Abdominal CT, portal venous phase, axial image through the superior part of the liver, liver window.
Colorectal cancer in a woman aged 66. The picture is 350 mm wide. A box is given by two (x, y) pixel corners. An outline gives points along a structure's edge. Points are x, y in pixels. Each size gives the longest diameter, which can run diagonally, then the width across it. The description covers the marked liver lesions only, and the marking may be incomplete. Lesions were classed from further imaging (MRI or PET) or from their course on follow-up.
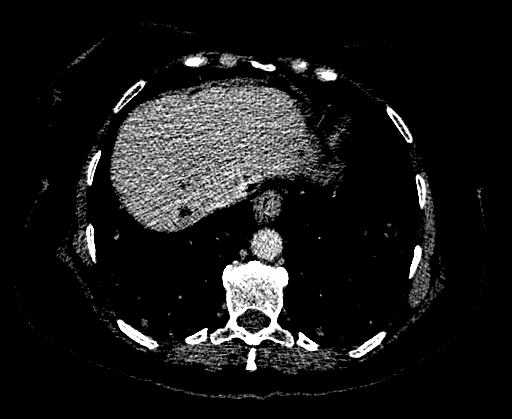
FINDINGS: This slice shows three marked liver lesions. (1) 9 mm hypoattenuating focal lesion in the right liver lobe, near the hepatic dome, outline (184, 205) (193, 212) (189, 215) (181, 216) (180, 210). (2) Hypoattenuating lesion, 7 by 5 mm, in the liver, near the dome, outline (180, 181) (186, 182) (187, 187) (185, 189) (180, 187). (3) Hypoattenuating focal lesion, 5 mm, in the left hepatic lobe, near the dome, within (298, 150)-(303, 157). Lesions 2 and 3 are too small to characterize.
IMPRESSION: Three liver lesions in both lobes, the largest 9 mm on this slice. All are hypoattenuating to the liver.
Final classification: All of them were benign.